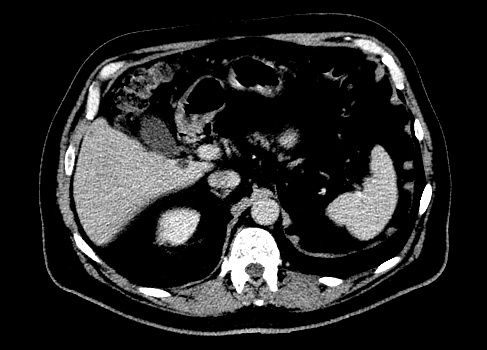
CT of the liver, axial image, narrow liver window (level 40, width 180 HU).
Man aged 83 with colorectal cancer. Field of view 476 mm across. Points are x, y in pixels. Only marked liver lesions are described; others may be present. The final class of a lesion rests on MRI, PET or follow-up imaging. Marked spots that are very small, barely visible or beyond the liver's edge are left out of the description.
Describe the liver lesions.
This slice shows a markedly hypoattenuating lesion of about 1.2 x 0.8 cm in the right lobe, in its inferior part, subcapsular.
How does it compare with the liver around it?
It has about 60 HU lower attenuation than the background liver (15 versus 75 HU). It is well circumscribed.
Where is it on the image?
Position: (182, 163).
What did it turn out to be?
Benign lesion.